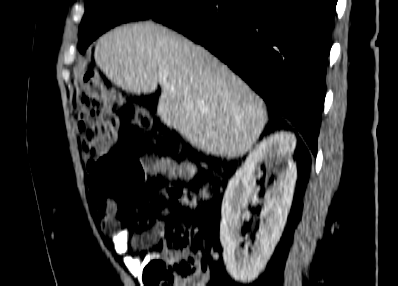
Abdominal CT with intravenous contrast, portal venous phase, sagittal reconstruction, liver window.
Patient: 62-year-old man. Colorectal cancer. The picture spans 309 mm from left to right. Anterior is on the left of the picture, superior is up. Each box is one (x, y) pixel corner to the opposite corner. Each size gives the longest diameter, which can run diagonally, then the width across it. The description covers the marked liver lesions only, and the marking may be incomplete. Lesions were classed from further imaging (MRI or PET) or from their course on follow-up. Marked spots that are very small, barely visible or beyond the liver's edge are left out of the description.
Findings: No liver lesion was outlined on this plane.